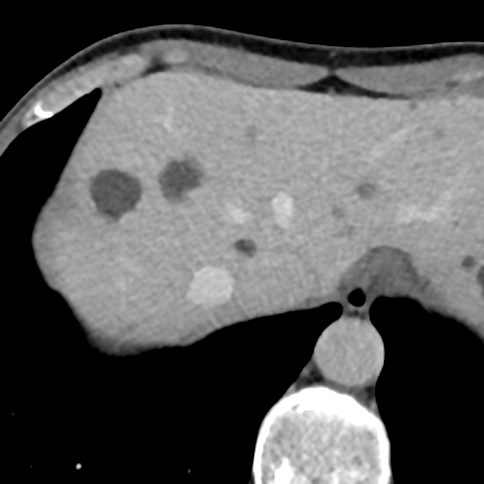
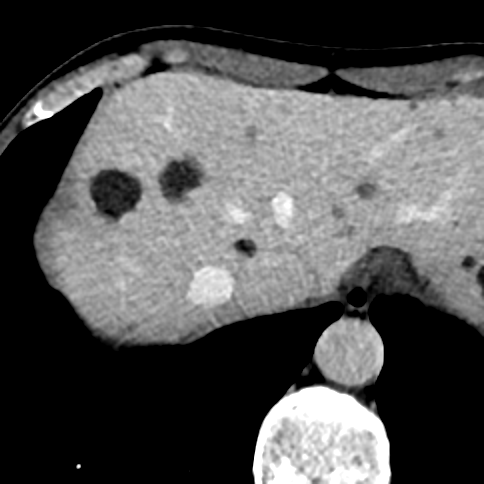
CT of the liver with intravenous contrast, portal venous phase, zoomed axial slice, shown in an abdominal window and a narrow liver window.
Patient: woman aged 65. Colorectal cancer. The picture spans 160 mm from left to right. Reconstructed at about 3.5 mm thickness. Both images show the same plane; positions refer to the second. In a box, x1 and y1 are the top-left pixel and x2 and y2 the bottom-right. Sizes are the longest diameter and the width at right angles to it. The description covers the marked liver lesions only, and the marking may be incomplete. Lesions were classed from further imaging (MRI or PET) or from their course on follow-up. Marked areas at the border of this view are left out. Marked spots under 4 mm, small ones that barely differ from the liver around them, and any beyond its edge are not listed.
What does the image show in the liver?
At least five marked liver lesions are seen on this slice.
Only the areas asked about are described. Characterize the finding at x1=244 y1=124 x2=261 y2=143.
Hypoattenuating lesion in the left liver lobe, about 6 mm. It is too small to characterize on this CT alone. It was classed as benign on MRI, PET or follow-up.
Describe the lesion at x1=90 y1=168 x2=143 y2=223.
Round markedly hypoattenuating lesion in the liver, about 18 by 18 mm. It measures about 10 HU relative to about 105 HU in the background liver. It is well defined. It proved benign.
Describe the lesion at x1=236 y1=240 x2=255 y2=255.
Hypoattenuating lesion in the liver, about 7 mm. It is too small to characterize. It was classed as benign.